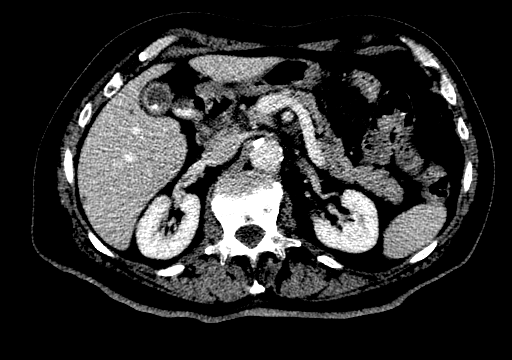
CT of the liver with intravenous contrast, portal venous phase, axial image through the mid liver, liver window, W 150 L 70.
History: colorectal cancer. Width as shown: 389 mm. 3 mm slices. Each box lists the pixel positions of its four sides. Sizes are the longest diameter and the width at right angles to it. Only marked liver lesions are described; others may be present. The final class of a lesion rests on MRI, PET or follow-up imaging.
Two focal liver lesions are marked on this slice. (1) Hypoattenuating lesion, 7 by 4 mm, in the right liver lobe, anteriorly, within left=129, top=107, right=134, bottom=115. (2) Hypoattenuating lesion, 6 by 4 mm, in the right hepatic lobe, subcapsular, within left=81, top=194, right=86, bottom=201. They are too small to characterize on this CT alone. On further imaging or long-term follow-up, both proved benign.